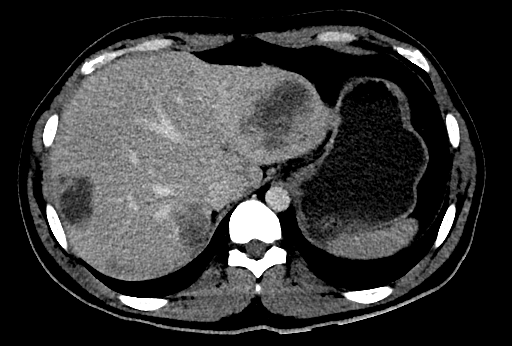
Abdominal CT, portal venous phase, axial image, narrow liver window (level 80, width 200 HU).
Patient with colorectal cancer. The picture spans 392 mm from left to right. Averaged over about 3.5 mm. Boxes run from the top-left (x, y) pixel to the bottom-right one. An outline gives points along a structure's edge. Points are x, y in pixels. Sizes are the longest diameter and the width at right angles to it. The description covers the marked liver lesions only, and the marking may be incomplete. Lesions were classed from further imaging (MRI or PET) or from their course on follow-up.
This slice shows four marked areas in the liver. Areas 2 and 4 join outside this slice. (1) Hypoattenuating lesion, 59 by 47 mm, mostly in the left hepatic lobe, outline 294,79 301,82 311,95 310,111 296,118 292,130 283,138 285,146 266,149 262,143 263,130 242,125 254,116 257,111 257,103 268,96 276,85 285,80. (2) 41 by 33 mm heterogeneous lesion in the right hepatic lobe, mostly 20 to 45 HU, within (57, 175) to (93, 224). (3) 32 by 26 mm hypoattenuating lesion mainly in the right lobe, about 55 HU, within (177, 205) to (209, 245). (4) Mildly hypoattenuating lesion, 16 by 12 mm, about 65 HU, in the right liver lobe, posteriorly, subcapsular, within (104, 260) to (123, 277). Area 1 has about 45 HU lower attenuation than the background liver (40 versus 85 HU). All of them proved to be malignant.